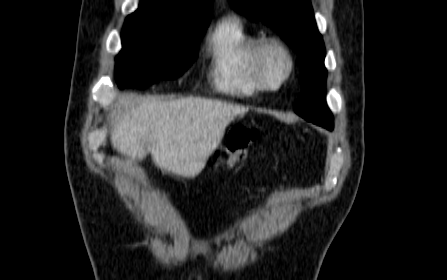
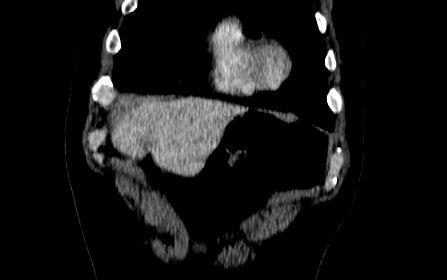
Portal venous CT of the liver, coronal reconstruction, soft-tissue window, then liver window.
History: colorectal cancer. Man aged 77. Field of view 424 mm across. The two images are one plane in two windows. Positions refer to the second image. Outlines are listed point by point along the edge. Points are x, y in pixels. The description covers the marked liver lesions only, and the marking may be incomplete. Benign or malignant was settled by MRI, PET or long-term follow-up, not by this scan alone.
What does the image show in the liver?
Hypoattenuating lesion in the liver, about 1.4 x 1.0 cm.
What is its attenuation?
It has about 25 HU lower attenuation than the background liver (80 versus 105 HU).
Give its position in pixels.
Outline: 140,135 149,135 149,138 147,139 148,144 137,144 137,139 139,138.
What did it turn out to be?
It was classed as benign on MRI, PET or follow-up.